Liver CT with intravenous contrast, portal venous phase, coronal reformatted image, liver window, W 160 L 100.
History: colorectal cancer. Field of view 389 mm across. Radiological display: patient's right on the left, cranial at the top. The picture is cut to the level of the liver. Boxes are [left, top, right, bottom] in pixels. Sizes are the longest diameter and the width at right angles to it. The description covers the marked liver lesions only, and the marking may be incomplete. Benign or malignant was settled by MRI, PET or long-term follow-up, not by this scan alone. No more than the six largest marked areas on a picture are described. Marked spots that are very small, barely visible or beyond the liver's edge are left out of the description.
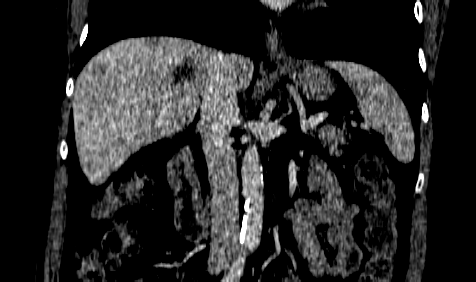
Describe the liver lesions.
This plane shows at least three marked liver lesions. (1) 28 x 23 mm hypoattenuating lesion in the liver, within [169, 54, 196, 82]. (2) Oval hypoattenuating focal lesion, 12 x 9 mm, about 80 HU, in the right lobe, within [94, 61, 105, 75]. (3) Hypoattenuating lesion, 9 x 6 mm, in the right hepatic lobe, with the plane passing through its anterior margin, within [148, 39, 157, 44].
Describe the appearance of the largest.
Lesion 1 measures about 45 HU relative to about 95 HU in the background liver.
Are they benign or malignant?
On further imaging or long-term follow-up, all of them proved benign.